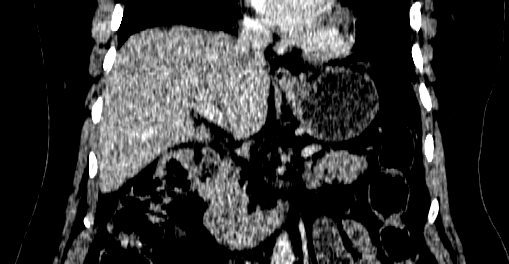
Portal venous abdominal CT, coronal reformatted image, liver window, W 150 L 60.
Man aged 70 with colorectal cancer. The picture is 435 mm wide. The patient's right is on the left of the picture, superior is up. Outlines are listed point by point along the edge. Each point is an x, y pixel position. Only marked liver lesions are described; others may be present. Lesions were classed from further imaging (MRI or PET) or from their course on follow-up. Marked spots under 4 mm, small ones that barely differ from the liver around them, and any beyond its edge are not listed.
- Findings: This plane shows an elongated hypoattenuating lesion of about 1.3 x 0.4 cm in the right hepatic lobe, near the hepatic dome, subcapsular.
- Position: 157,26 171,26 171,29 157,29.
- Impression: Elongated hypoattenuating lesion of 1.3 cm in the right hepatic lobe.
- Outcome: On further imaging or long-term follow-up, it proved benign.